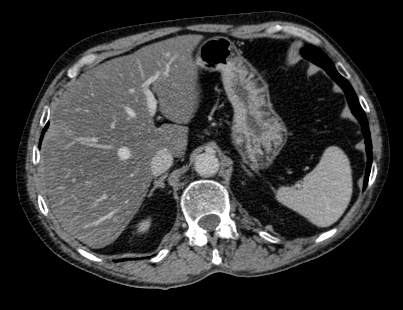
Contrast-enhanced CT of the liver, axial image, abdominal window (level 50, width 350 HU).
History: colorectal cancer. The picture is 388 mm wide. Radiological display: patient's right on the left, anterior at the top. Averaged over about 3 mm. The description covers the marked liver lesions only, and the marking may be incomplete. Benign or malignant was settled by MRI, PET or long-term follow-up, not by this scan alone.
FINDINGS: No liver lesion is outlined on this slice.